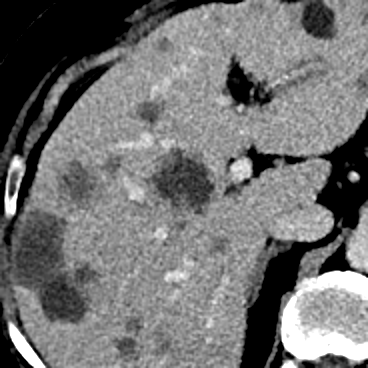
CT of the liver, portal venous phase, zoomed axial slice, narrow liver window (level 70, width 160 HU).
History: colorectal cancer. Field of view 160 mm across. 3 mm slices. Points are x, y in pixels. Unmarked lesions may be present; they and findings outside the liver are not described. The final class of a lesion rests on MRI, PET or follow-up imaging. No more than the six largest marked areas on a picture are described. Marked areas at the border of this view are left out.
{"findings": "At least nine marked areas are seen in the liver on this slice. Areas 1 and 3 are parts of one outlined lesion. (1) Hypoattenuating lesion, 5.2 x 3.3 cm, in the right liver lobe, at (63, 294). (2) Hypoattenuating focal lesion, 2.9 x 2.6 cm, about 30 HU, in the liver, at (186, 181). (3) 2.1 x 2.0 cm round hypoattenuating lesion in the right hepatic lobe, about 55 HU, at (79, 187). (4) Hypoattenuating lesion, 1.2 x 1.0 cm, about 50 HU, in the right liver lobe, at (152, 112). (5) 1.0 x 0.9 cm hypoattenuating lesion in the right hepatic lobe, at (128, 348). (6) Hypoattenuating focal lesion, 0.9 cm, in the liver, at (164, 44).", "appearance": "Area 1 has about 50 HU lower attenuation than the background liver (30 versus 80 HU).", "impression": "Multiple liver lesions, up to 5.2 cm here. All are hypoattenuating to the liver.", "outcome": "Areas 1, 3, 4, 5 and 6 were malignant; area 2 was benign."}